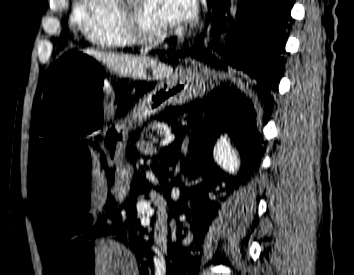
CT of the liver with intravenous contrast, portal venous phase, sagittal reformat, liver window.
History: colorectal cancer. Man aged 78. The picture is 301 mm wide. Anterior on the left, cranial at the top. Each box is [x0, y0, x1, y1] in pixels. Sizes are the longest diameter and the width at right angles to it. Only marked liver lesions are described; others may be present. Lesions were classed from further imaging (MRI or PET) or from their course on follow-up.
Description: This plane shows a hypoattenuating lesion of about 0.9 x 0.7 cm in the left lobe. It is too small to characterize. Position: [144, 68, 153, 74].
Conclusion: Hypoattenuating lesion of 0.9 cm in the left lobe.
Outcome: MRI, PET or follow-up imaging showed it to be benign.